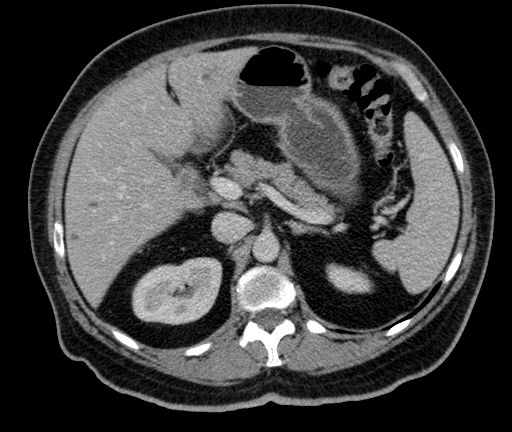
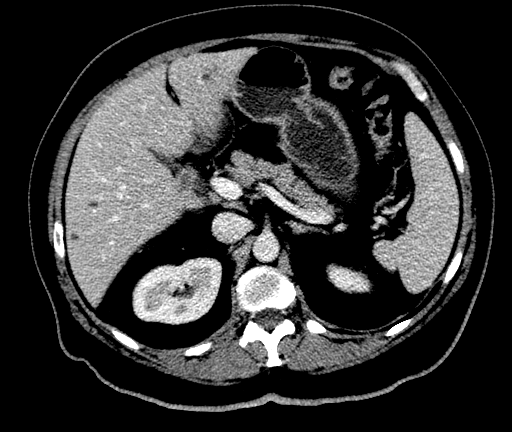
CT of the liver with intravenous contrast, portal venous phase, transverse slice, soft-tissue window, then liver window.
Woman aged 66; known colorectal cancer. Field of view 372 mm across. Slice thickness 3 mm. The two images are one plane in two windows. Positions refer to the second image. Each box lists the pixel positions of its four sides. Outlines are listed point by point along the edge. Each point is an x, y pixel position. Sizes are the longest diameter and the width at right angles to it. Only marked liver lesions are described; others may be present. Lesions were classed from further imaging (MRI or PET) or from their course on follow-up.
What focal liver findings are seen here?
This slice shows three marked liver lesions. (1) Hypoattenuating lesion, 9 by 6 mm, in the right liver lobe, outline (89, 200) (96, 200) (98, 202) (98, 206) (87, 206) (86, 205). (2) 7 by 5 mm hypoattenuating lesion in the right lobe, outline (71, 234) (75, 234) (79, 237) (75, 240) (72, 240) (70, 238). (3) 5 by 3 mm hypoattenuating lesion in the left liver lobe, with the slice passing through its superior margin, within left=202, top=75, right=208, bottom=78. Lesion 2 is too small to characterize on this CT alone.
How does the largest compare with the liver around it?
Lesion 1 is too small to characterize.
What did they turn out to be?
All of them were classed as benign on MRI, PET or follow-up.